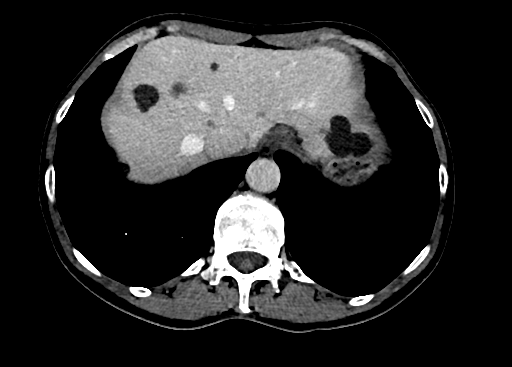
Portal venous liver CT, three planes through one lesion, liver window.
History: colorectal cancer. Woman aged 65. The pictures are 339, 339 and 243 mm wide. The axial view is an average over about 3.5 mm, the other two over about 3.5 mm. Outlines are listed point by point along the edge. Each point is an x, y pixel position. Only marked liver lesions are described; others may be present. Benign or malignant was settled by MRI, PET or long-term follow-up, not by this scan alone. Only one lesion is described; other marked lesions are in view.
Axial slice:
Markedly hypoattenuating lesion mainly in the left lobe, about 3.3 x 2.5 cm. It measures about -5 HU relative to about 100 HU in the adjacent liver. Its outline runs through (337, 114) (348, 120) (350, 125) (349, 130) (351, 132) (367, 136) (370, 142) (370, 147) (367, 151) (363, 153) (351, 153) (344, 158) (337, 158) (334, 156) (326, 144) (324, 133) (330, 128) (331, 118).
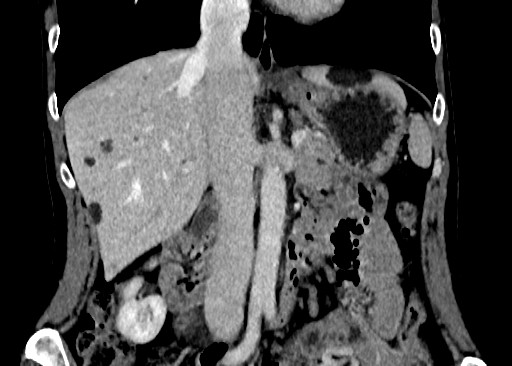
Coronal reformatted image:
3.1 x 1.5 cm. Its edge follows (332, 65) (344, 65) (349, 69) (367, 69) (371, 74) (370, 81) (365, 84) (335, 86) (334, 82) (330, 81) (328, 77) (325, 77) (326, 72).
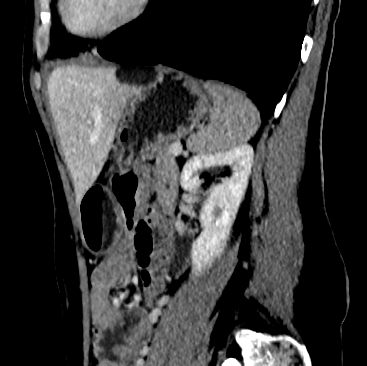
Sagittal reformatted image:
3.0 x 1.6 cm. Outline: (146, 63) (150, 63) (151, 65) (157, 67) (158, 73) (154, 81) (148, 82) (145, 86) (130, 86) (127, 82) (118, 81) (118, 78) (114, 73) (117, 67) (138, 69).
Summary: Over all slices, the lesion is 3.6 x 3.0 x 1.6 cm in extent (transverse x anteroposterior x craniocaudal), about 5.3 mL.
Outcome: It was classed as benign on MRI, PET or follow-up.